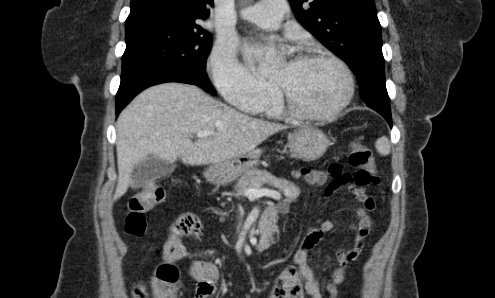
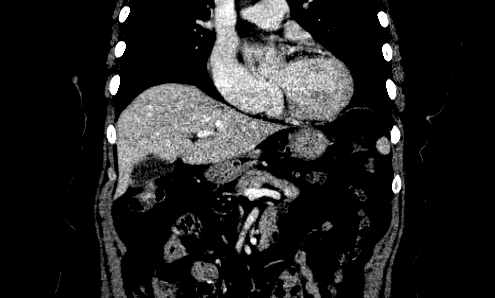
CT abdomen, portal venous phase, coronal reformat, soft-tissue window, then liver window.
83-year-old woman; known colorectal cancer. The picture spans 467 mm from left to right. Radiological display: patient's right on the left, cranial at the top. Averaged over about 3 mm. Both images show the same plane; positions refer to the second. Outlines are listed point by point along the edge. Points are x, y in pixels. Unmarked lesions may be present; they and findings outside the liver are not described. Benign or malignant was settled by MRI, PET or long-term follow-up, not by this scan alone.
- Findings: No focal liver lesion is marked on this plane.